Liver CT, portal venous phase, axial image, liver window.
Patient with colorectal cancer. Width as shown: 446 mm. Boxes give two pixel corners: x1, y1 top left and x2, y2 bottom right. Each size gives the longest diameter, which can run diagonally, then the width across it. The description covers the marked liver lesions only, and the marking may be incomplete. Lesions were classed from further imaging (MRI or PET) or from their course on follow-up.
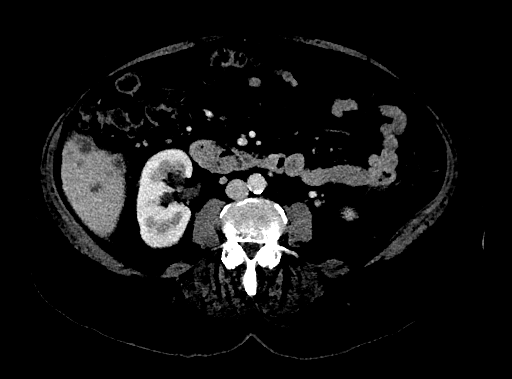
Three focal liver lesions are marked on this slice. (1) 21 by 15 mm ovoid hypoattenuating focal lesion in the right lobe, subcapsular, with the slice passing through its inferior margin, within x1=73 y1=135 x2=95 y2=154. (2) Oval hypoattenuating lesion, 10 by 7 mm, in the right hepatic lobe, with the slice passing through its inferior margin, within x1=114 y1=159 x2=121 y2=170. (3) Hypoattenuating lesion, 10 by 6 mm, in the right liver lobe, within x1=91 y1=183 x2=101 y2=191. Lesion 1 has about 40 HU lower attenuation than the background liver (35 versus 75 HU). All of them proved malignant.